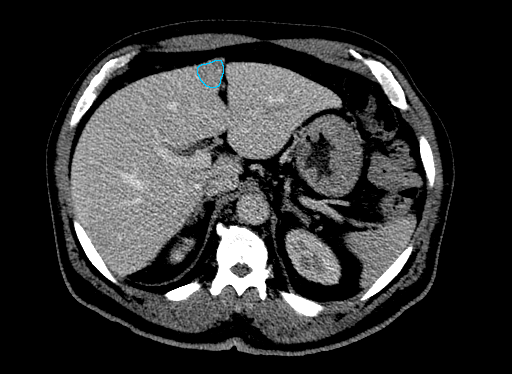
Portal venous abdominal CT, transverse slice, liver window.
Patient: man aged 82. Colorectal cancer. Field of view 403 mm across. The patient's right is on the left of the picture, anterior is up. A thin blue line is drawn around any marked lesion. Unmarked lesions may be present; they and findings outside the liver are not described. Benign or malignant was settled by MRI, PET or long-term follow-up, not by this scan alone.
- Findings: A mildly hypoattenuating lesion is seen in the left hepatic lobe; it measures about 21 x 19 mm on this slice.
- Appearance: It has about 10 HU lower attenuation than the background liver (85 versus 95 HU).
- Impression: Mildly hypoattenuating lesion of 21 mm in the left hepatic lobe.
- Outcome: It proved benign.